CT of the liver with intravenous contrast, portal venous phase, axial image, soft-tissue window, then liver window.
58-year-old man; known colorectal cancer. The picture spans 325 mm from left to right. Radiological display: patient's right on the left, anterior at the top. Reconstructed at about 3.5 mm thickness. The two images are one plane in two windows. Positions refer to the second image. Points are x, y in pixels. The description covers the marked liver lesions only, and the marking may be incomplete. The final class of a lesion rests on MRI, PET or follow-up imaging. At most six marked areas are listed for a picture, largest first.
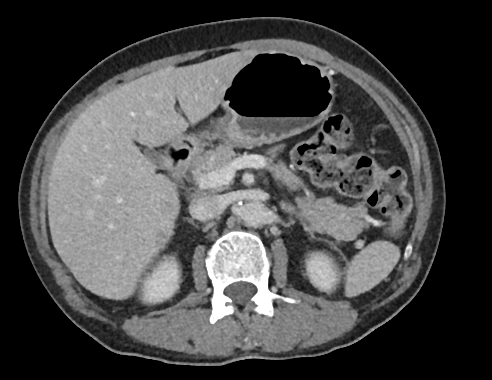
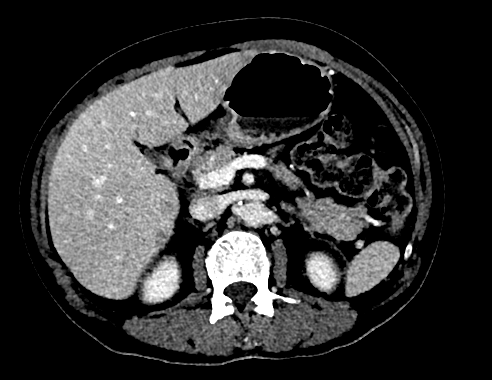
- Findings: Two focal liver lesions are marked on this slice. (1) Mildly hypoattenuating lesion, 14 x 12 mm, in the right lobe, subcapsular, at (168, 207). (2) 13 x 10 mm oval hypoattenuating lesion in the right lobe, subcapsular, about 80 HU, at (162, 235).
- Appearance: Lesion 1 measures about 90 HU relative to about 105 HU in the background liver.
- Impression: Two liver lesions in the right lobe, the larger 14 mm on this slice.
- Outcome: Both were malignant.